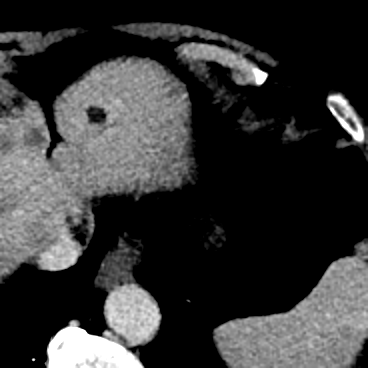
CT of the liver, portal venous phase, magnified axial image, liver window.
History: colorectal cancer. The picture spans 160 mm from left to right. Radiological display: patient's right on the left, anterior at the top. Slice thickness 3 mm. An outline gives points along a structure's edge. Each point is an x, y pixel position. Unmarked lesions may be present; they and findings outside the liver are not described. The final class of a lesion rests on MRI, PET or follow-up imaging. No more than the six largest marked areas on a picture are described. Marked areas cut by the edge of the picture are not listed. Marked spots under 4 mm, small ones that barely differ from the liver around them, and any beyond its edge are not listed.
At least two marked liver lesions are seen on this slice. (1) 1.0 x 0.9 cm round markedly hypoattenuating focal lesion in the left lobe, outline (92, 104) (101, 106) (107, 112) (107, 121) (103, 125) (88, 123) (86, 110). (2) Hypoattenuating lesion, 0.9 cm, in the left lobe, outline (32, 126) (39, 126) (45, 130) (43, 132) (45, 137) (39, 145) (32, 145) (28, 141). Lesion 2 is too small to characterize on this CT alone. Lesion 1 measures about 5 HU relative to about 80 HU in the background liver. It is well circumscribed. Lesion 2 was malignant; lesion 1 was benign.